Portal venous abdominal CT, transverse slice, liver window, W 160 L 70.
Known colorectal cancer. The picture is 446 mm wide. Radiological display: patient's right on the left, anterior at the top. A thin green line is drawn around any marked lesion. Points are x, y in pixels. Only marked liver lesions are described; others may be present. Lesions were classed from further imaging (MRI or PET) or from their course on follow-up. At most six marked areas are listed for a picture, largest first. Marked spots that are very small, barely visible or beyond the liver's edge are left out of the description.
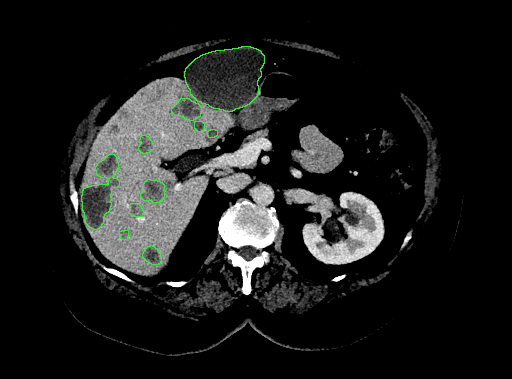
Liver: At least nine marked areas are seen in the liver on this slice. Areas 1 and 3 join outside this slice. (1) Markedly hypoattenuating lesion, 7.1 x 5.4 cm, mostly in the left hepatic lobe, extending to the liver capsule, at (227, 79). (2) 6.7 x 2.9 cm heterogeneous lesion in the right lobe, mostly 25 to 50 HU, at (96, 200). (3) 2.5 x 1.8 cm hypoattenuating lesion in the liver, at (186, 108). (4) 2.0 x 1.9 cm round hypoattenuating focal lesion in the right hepatic lobe, at (153, 190). (5) Ovoid hypoattenuating lesion, 1.7 x 1.3 cm, in the right lobe, at (151, 254). (6) Hypoattenuating lesion, 1.5 x 1.2 cm, in the right lobe, at (146, 145). Area 1 measures about 15 HU relative to about 80 HU in the background liver.
Summary: Multiple liver lesions, up to 7.1 cm here.
Final class: All of them proved malignant.